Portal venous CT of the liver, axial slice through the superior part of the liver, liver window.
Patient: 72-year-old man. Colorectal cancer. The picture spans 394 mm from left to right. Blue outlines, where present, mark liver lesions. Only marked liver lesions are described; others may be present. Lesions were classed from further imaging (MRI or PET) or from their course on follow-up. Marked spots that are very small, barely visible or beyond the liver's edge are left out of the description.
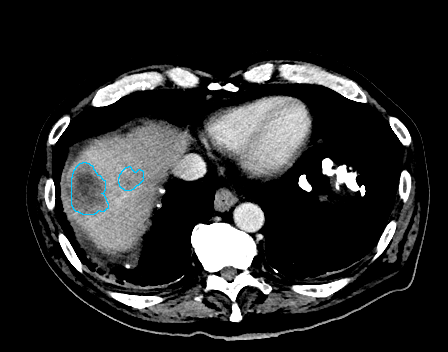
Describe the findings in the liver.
A heterogeneous lesion is seen in the right lobe, near the hepatic dome; it measures about 46 x 35 mm on this slice. This is a slice through the superior margin of the lesion.
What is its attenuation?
It measures mostly 20 to 45 HU, relative to about 70 HU in the background liver.
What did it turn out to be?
Malignant.